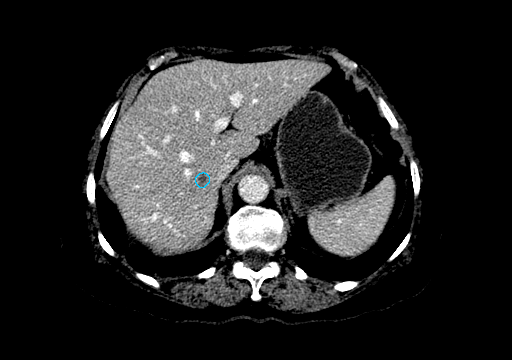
CT of the upper abdomen, portal venous phase, transverse slice, narrow liver window (level 80, width 180 HU).
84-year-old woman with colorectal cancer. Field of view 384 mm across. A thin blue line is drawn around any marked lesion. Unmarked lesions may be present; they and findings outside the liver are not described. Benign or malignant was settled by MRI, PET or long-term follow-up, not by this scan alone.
FINDINGS: Hypoattenuating focal lesion in the liver, about 8 mm. This slice passes through the superior margin of the lesion.
IMPRESSION: Hypoattenuating focal lesion in the liver, 8 mm on this slice.
Final class: Benign.